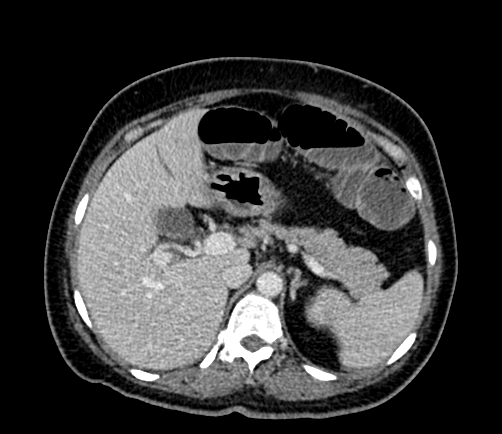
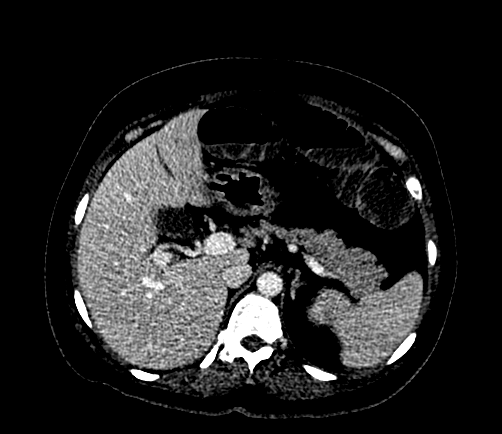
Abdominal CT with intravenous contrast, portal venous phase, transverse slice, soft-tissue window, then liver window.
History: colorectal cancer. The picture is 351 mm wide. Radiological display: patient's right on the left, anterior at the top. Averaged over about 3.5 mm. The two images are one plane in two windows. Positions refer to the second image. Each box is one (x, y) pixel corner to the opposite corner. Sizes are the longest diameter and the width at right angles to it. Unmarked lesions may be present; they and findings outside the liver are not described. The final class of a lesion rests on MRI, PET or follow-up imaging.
No focal liver lesion is marked on this slice. Liver attenuation is about 120 HU.